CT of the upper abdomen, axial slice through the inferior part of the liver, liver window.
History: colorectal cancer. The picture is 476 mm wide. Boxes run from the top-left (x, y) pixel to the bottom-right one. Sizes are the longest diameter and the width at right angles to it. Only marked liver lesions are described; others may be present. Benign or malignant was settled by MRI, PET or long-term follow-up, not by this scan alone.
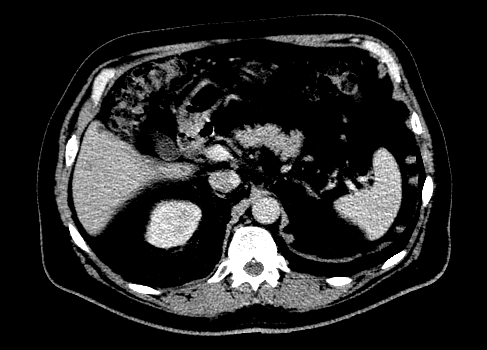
FINDINGS: Hypoattenuating focal lesion in the right hepatic lobe, in its inferior part, subcapsular, about 0.9 x 0.6 cm. It is too small to characterize. It lies within (97, 125) to (103, 133).
Impression: Hypoattenuating focal lesion in the right hepatic lobe, 0.9 cm on this slice.
Outcome: It was classed as benign on MRI, PET or follow-up.